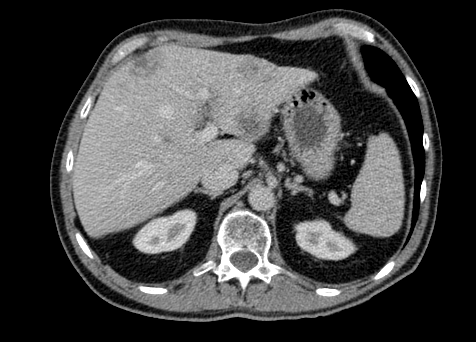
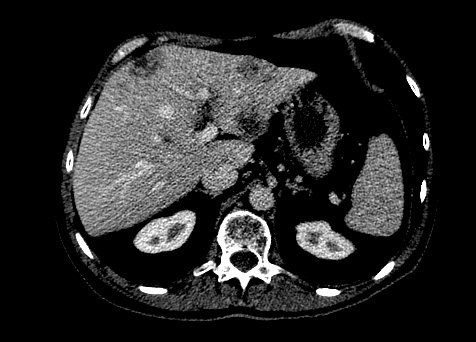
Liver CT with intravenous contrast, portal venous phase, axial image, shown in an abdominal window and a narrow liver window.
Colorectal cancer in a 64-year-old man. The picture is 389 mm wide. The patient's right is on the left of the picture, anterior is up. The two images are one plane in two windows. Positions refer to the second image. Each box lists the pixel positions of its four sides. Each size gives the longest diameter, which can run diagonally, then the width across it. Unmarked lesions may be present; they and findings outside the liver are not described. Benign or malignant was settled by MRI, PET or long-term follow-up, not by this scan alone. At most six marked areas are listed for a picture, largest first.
Four marked areas are seen in the liver on this slice. Areas 3 and 4 join outside this slice. (1) Round hypoattenuating focal lesion, 27 by 26 mm, in the left hepatic lobe, within left=235, top=109, right=265, bottom=141. (2) 29 by 20 mm ovoid heterogeneous focal lesion in the liver, mostly 40 to 80 HU, within left=130, top=52, right=162, bottom=76. (3) Rounded hypoattenuating lesion, 19 by 18 mm, about 70 HU, in the left lobe, within left=237, top=57, right=261, bottom=81. (4) 10 by 6 mm ovoid hypoattenuating lesion in the left lobe, about 75 HU, within left=262, top=74, right=274, bottom=81. Area 1's attenuation is about 50 HU; the background liver is about 95 HU. On further imaging or long-term follow-up, all of them proved benign.